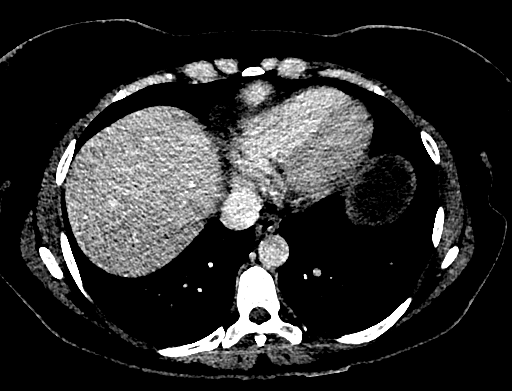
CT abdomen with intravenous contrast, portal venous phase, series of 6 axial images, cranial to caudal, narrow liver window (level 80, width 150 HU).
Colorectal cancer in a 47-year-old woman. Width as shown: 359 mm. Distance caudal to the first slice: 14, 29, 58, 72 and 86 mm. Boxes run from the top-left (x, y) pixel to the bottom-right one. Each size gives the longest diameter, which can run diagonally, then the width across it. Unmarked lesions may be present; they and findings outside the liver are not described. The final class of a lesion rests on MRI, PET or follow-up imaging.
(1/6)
No liver lesion is outlined on this slice.
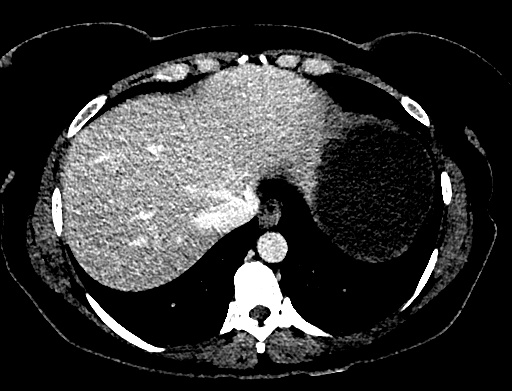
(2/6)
No focal liver lesion is marked on this slice.
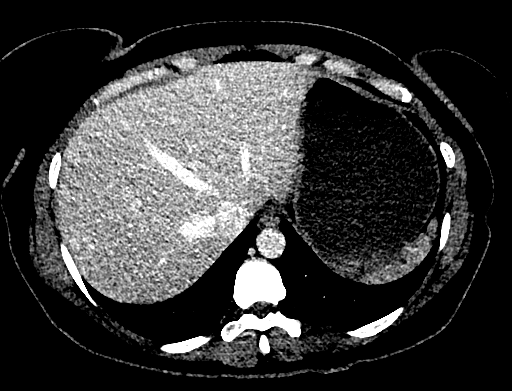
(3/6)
No liver lesion is outlined on this slice.
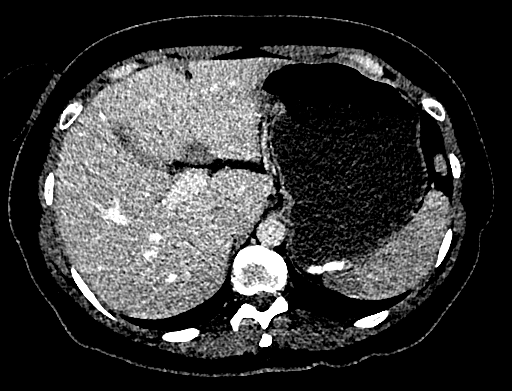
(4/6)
There is a hypoattenuating lesion in the liver, measuring about 14 x 11 mm. Its attenuation is about 75 HU; the background liver is about 100 HU. Its bounding box is (170, 59) to (187, 75).
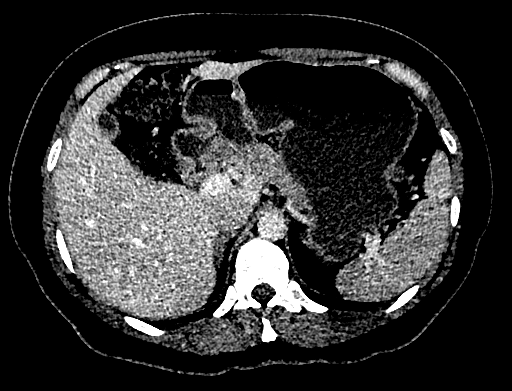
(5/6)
No focal liver lesion is marked on this slice.
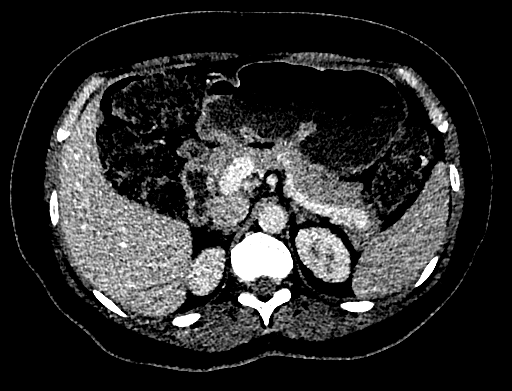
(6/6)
No liver lesion is outlined on this slice.
Summary: One liver lesion is marked in the scan. Over all its slices, it spans 18 mm transverse, 15 mm anteroposterior and 10 mm craniocaudal, volume about 0.88 mL.
Outcome: On further imaging or long-term follow-up, it proved benign.